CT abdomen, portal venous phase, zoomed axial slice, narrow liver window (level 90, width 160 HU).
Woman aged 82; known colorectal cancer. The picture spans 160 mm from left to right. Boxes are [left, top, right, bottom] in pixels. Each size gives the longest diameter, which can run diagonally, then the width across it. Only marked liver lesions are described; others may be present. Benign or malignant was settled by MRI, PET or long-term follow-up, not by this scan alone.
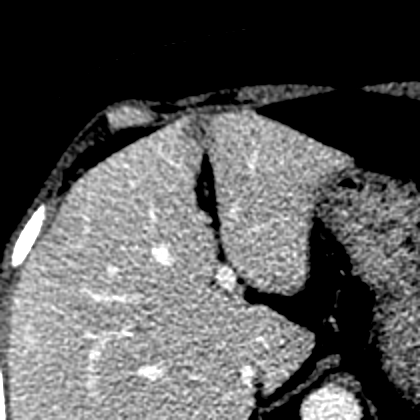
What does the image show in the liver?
This slice shows a round hypoattenuating lesion of about 13 by 12 mm in the liver.
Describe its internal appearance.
Its attenuation is about 75 HU; the background liver is about 115 HU.
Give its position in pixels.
It lies within [180, 116, 215, 149].
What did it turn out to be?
It proved benign.